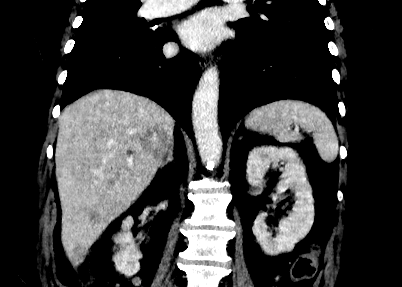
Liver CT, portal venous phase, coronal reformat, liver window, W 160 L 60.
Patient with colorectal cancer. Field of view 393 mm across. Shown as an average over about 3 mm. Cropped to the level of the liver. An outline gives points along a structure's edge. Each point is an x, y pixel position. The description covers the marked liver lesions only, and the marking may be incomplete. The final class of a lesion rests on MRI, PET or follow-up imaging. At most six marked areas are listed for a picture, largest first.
This plane shows three marked liver lesions. (1) 35 by 31 mm round hypoattenuating mass lesion in the liver, outline (153, 124) (160, 125) (161, 127) (165, 128) (165, 130) (170, 134) (169, 148) (164, 157) (161, 158) (155, 157) (150, 151) (148, 151) (147, 149) (144, 148) (143, 143) (140, 139) (140, 137) (142, 136) (142, 134) (146, 130) (146, 128). (2) Hypoattenuating lesion, 17 by 14 mm, about 70 HU, in the right lobe, outline (77, 244) (81, 244) (86, 247) (86, 252) (83, 259) (80, 260) (76, 259) (76, 257) (73, 256) (75, 255) (73, 252) (73, 248). (3) 12 by 10 mm hypoattenuating lesion in the right lobe, about 65 HU, outline (93, 211) (97, 211) (97, 213) (99, 214) (99, 219) (97, 220) (97, 222) (93, 222) (93, 220) (90, 219) (90, 214) (92, 214). Lesion 1's attenuation is about 65 HU; the background liver is about 85 HU. MRI, PET or follow-up imaging showed all of them to be benign.